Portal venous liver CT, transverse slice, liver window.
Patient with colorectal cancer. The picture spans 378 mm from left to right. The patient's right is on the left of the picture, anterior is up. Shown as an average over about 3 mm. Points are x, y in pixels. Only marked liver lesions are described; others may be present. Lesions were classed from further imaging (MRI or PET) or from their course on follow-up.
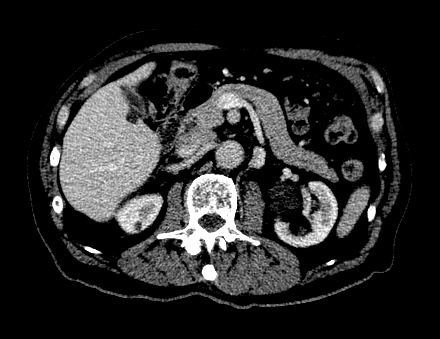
Hypoattenuating focal lesion in the right liver lobe, about 11 by 8 mm. Its attenuation is about 55 HU; the background liver is about 150 HU. It is well defined. Location on the image: (133, 119). On further imaging or long-term follow-up, it proved benign.